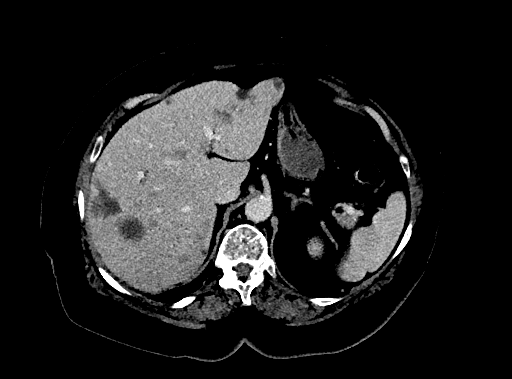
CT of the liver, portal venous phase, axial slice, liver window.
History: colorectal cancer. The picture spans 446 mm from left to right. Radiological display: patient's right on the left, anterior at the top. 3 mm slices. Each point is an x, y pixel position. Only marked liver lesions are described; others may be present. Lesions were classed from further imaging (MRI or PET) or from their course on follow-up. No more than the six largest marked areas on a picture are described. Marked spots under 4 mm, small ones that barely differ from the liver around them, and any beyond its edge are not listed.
Findings: At least eight marked areas are seen in the liver on this slice. Areas 1 and 2 are parts of one outlined lesion. (1) 36 x 26 mm heterogeneous mass in the right hepatic lobe, at (103, 205). (2) 26 x 23 mm round hypoattenuating focal lesion in the right hepatic lobe, about 30 HU, at (131, 229). (3) Markedly hypoattenuating lesion, 12 x 10 mm, about 15 HU, in the left hepatic lobe, subcapsular, at (242, 94). (4) 10 x 8 mm hypoattenuating lesion in the left hepatic lobe, subcapsular, about 30 HU, at (279, 84). (5) 10 x 8 mm hypoattenuating focal lesion in the liver, at (182, 154). (6) 8 x 6 mm hypoattenuating lesion in the left liver lobe, with the slice passing through its inferior margin, at (226, 115). Area 1 measures mostly 25 to 50 HU, relative to about 75 HU in the background liver.
Summary: Multiple liver lesions in both lobes, up to 36 mm here.
Result of further work-up: Areas 1, 2, 4, 5 and 6 were malignant; area 3 was benign.